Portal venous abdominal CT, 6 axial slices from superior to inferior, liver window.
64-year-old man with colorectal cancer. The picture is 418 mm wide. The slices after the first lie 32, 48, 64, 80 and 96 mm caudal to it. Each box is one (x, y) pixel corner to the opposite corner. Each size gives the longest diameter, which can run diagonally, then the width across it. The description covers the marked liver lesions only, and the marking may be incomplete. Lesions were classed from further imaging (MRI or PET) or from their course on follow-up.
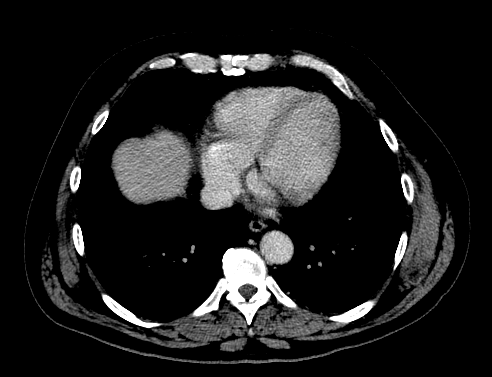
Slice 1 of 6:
No focal liver lesion is marked on this slice. Liver attenuation is about 85 HU.
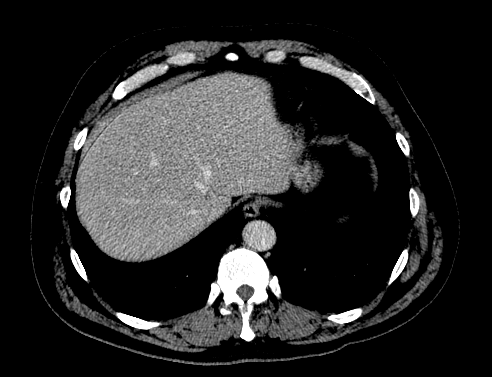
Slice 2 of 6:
No focal lesion was marked in the liver shown. The liver measures about 85 HU.
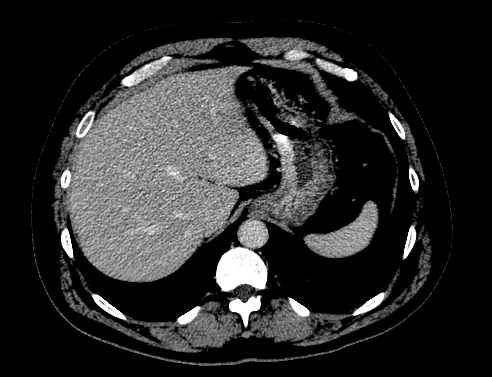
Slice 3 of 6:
No focal liver lesion is marked on this slice. Liver attenuation is about 80 HU.
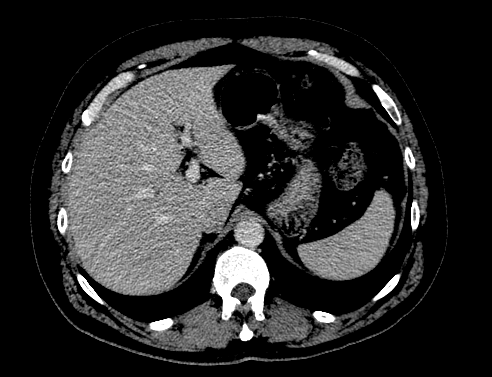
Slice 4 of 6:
No liver lesion was outlined on this slice. The liver measures about 80 HU.
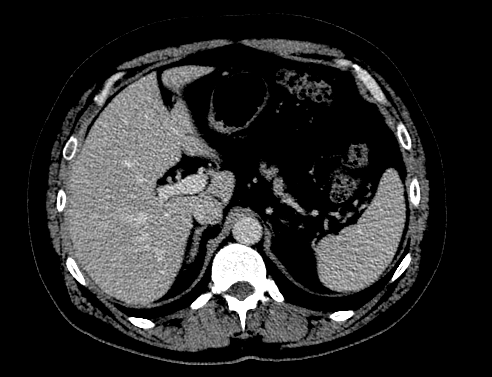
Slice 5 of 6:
No liver lesion was outlined on this slice. Liver attenuation is about 85 HU.
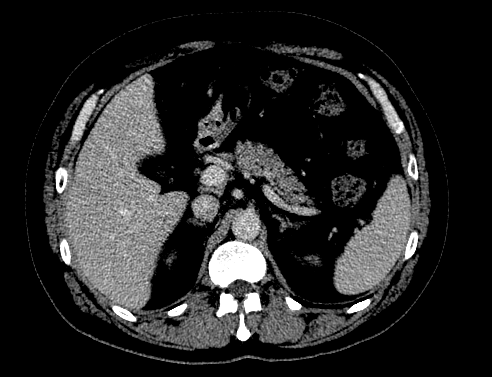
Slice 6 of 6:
No focal liver lesion is marked on this slice. The liver measures about 85 HU.
Conclusion: No focal liver lesion is marked in this scan.